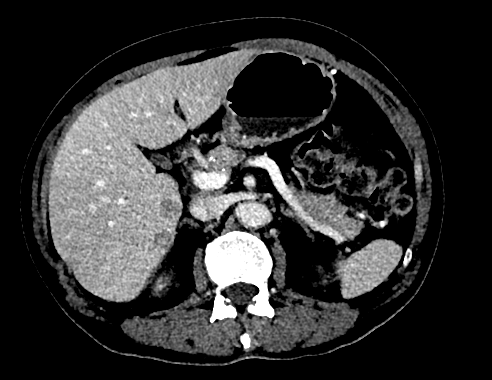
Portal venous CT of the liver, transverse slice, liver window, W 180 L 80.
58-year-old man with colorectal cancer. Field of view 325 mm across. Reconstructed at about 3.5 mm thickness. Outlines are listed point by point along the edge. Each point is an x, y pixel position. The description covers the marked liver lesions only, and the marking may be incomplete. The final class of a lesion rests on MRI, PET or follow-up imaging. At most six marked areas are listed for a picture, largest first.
FINDINGS: Two focal liver lesions are marked on this slice. (1) Ovoid hypoattenuating lesion, 22 x 13 mm, in the right lobe, subcapsular, outline 161,227 170,228 174,238 164,249 157,253 153,253 146,248 146,245 156,230. (2) Oval hypoattenuating lesion, 18 x 14 mm, about 80 HU, in the right lobe, subcapsular, outline 170,196 182,202 182,205 170,219 164,219 158,214 158,206 162,200. Lesion 1 has about 25 HU lower attenuation than the background liver (85 versus 110 HU).
Impression: Two liver lesions in the right lobe, the larger 22 mm on this slice.
Final classification: Both were malignant.